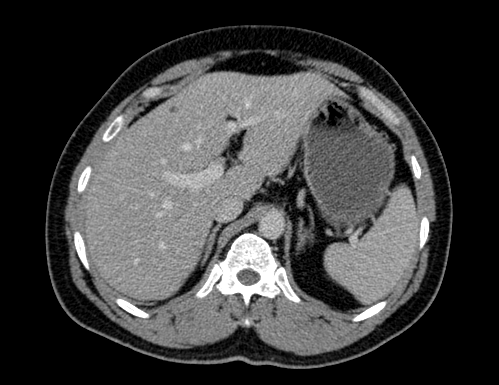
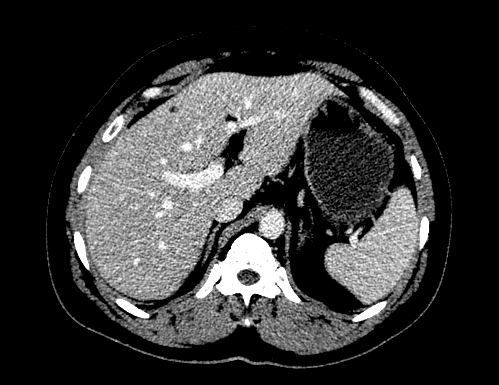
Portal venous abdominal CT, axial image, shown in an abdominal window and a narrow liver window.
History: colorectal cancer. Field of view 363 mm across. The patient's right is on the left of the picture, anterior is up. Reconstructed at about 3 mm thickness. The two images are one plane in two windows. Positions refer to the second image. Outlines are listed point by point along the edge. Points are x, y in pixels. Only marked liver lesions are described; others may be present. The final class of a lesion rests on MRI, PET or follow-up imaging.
Findings: There is a hypoattenuating lesion in the liver, measuring about 0.8 cm. It is too small to characterize on this CT alone. Its edge follows (172, 104) (177, 107) (177, 112) (172, 113) (168, 110).
IMPRESSION: Hypoattenuating lesion in the liver, 0.8 cm on this slice.
Outcome: It was classed as benign on MRI, PET or follow-up.